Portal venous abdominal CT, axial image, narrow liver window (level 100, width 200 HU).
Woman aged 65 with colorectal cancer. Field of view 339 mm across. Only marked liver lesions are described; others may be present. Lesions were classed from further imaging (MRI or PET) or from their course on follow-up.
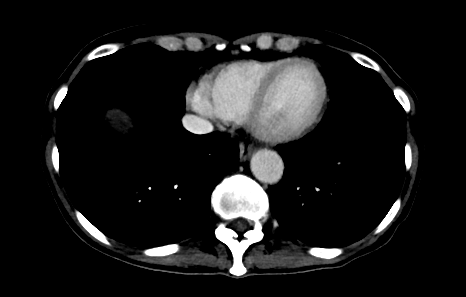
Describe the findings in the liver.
This slice shows a markedly hypoattenuating focal lesion of about 20 by 15 mm in the right lobe, subcapsular. This is a slice through the superior margin of the lesion.
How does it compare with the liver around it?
It measures about 15 HU relative to about 125 HU in the background liver.
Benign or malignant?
It was classed as malignant on MRI, PET or follow-up.